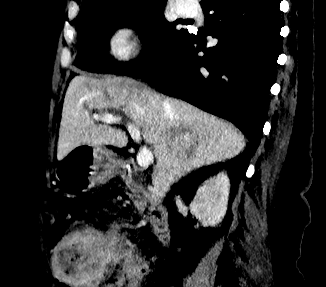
CT abdomen with intravenous contrast, portal venous phase, sagittal reconstruction, narrow liver window (level 60, width 160 HU).
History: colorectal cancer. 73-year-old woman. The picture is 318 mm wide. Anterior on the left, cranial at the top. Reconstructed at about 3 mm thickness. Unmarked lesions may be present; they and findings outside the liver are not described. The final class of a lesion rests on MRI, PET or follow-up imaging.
Findings: A mildly hypoattenuating lesion is seen in the liver; it measures about 3.9 x 3.1 cm on this plane. It has about 15 HU lower attenuation than the background liver (70 versus 85 HU).
IMPRESSION: Mildly hypoattenuating lesion in the liver, 3.9 cm on this plane.
Outcome: It was classed as benign on MRI, PET or follow-up.